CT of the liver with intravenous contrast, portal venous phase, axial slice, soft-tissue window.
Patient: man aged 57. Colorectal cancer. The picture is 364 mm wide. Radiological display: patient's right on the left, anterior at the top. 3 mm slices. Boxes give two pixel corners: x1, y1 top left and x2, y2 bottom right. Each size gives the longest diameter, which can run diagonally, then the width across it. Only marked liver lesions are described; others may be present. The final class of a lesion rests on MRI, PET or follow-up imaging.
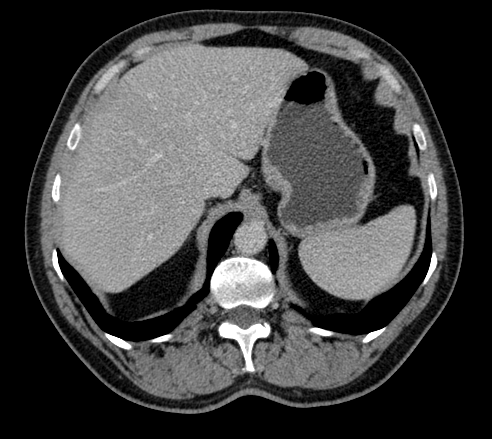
No focal lesion was marked in the liver shown. The liver measures about 90 HU.